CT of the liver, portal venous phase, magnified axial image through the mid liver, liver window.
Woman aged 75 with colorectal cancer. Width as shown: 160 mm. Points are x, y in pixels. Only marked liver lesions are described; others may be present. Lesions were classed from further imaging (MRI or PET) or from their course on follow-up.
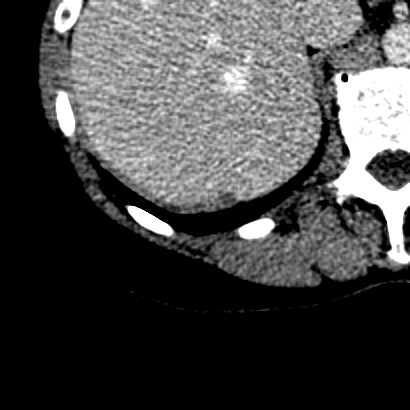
There is a hypoattenuating focal lesion in the right liver lobe, posteriorly, subcapsular, measuring about 9 x 5 mm. It is too small to characterize. It lies at (224, 196). On further imaging or long-term follow-up, it proved benign.